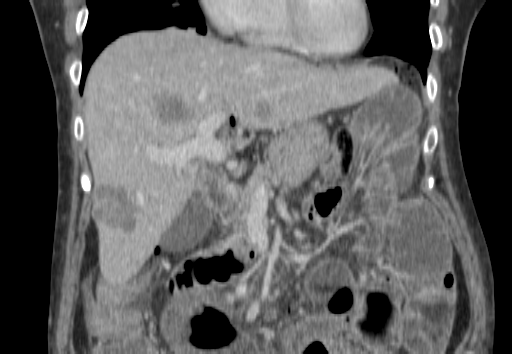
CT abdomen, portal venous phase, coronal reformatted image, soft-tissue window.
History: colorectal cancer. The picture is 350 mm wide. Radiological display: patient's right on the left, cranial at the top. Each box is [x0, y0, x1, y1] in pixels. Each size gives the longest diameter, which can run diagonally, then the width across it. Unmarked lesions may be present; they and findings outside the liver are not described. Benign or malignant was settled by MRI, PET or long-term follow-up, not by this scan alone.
FINDINGS: Three marked liver lesions are seen on this plane. (1) 40 x 30 mm hypoattenuating mass lesion in the right lobe, within [95, 184, 139, 233]. (2) Hypoattenuating mass, 31 x 24 mm, in the liver, within [152, 88, 193, 122]. (3) Hypoattenuating lesion, 15 x 12 mm, in the left hepatic lobe, within [256, 99, 272, 119]. Lesion 1 has about 45 HU lower attenuation than the background liver (50 versus 95 HU).
Conclusion: Three liver lesions in both lobes, the largest 40 mm on this plane. All are hypoattenuating to the liver.
Outcome: MRI, PET or follow-up imaging showed all of them to be malignant.